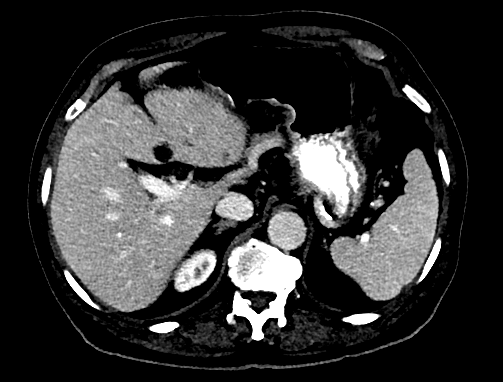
Abdominal CT, portal venous phase, axial slice, liver window.
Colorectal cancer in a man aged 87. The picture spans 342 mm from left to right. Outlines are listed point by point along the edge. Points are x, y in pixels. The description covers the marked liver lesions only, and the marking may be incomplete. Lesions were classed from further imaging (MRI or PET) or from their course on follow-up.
Findings: No focal lesion was marked in the liver shown. The liver measures about 115 HU.